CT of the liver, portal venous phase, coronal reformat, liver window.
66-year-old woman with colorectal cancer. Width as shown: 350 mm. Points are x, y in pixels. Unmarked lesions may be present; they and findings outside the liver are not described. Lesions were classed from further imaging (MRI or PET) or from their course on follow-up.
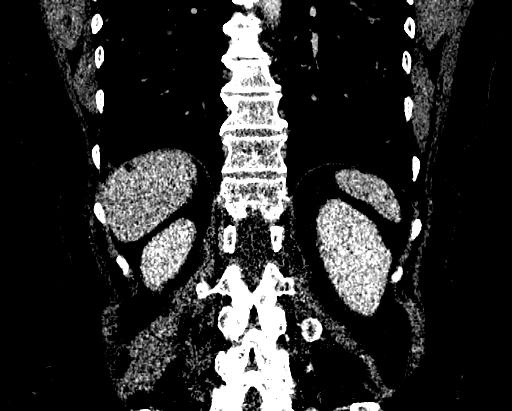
- Findings: This plane shows a hypoattenuating focal lesion of about 0.9 x 0.6 cm in the right hepatic lobe, subcapsular.
- Position: It lies at (128, 168).
- Impression: Hypoattenuating focal lesion in the right hepatic lobe, 0.9 cm on this plane.
- Outcome: It proved benign.